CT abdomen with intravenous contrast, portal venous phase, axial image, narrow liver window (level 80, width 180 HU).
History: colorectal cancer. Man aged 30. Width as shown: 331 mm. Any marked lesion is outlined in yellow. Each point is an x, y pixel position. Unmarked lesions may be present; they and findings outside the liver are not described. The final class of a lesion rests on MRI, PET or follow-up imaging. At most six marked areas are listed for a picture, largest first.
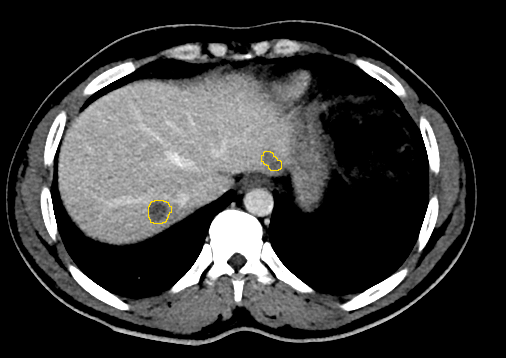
FINDINGS: Two marked liver lesions are seen on this slice. (1) 15 by 14 mm rounded hypoattenuating focal lesion in the right liver lobe, at (158, 211). (2) Oval hypoattenuating focal lesion, 15 by 8 mm, in the liver, at (268, 158). Lesion 1's attenuation is about 50 HU; the background liver is about 100 HU.
IMPRESSION: Two liver lesions, the larger 15 mm on this slice.
Outcome: MRI, PET or follow-up imaging showed both to be benign.